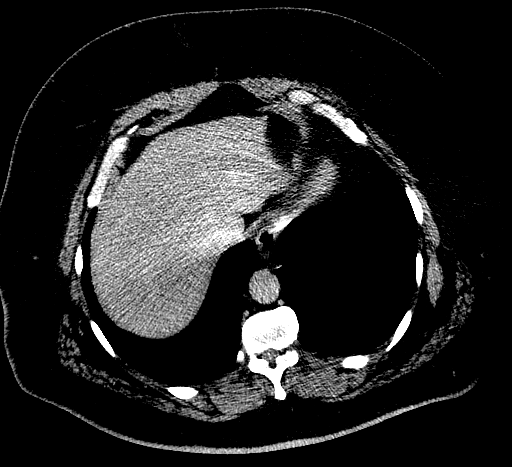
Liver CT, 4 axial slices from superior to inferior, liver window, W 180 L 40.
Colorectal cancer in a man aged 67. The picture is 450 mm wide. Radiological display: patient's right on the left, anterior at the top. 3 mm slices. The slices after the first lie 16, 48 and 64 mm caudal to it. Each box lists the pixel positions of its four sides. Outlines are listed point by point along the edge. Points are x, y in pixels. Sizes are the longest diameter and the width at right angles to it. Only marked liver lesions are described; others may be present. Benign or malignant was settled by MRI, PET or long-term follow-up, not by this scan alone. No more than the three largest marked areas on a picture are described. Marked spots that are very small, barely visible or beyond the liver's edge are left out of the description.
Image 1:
No liver lesion is outlined on this slice.
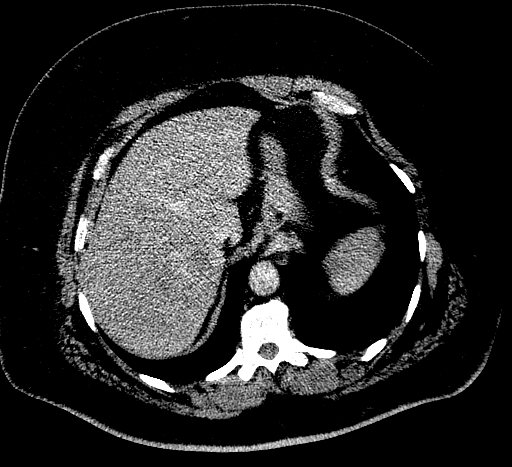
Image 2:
No focal lesion was marked in the liver shown.
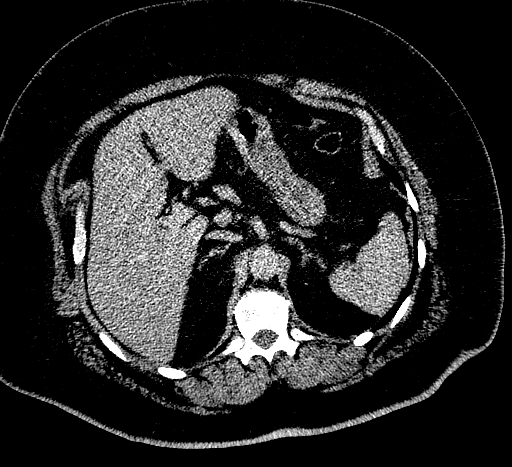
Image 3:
No focal liver lesion is marked on this slice.
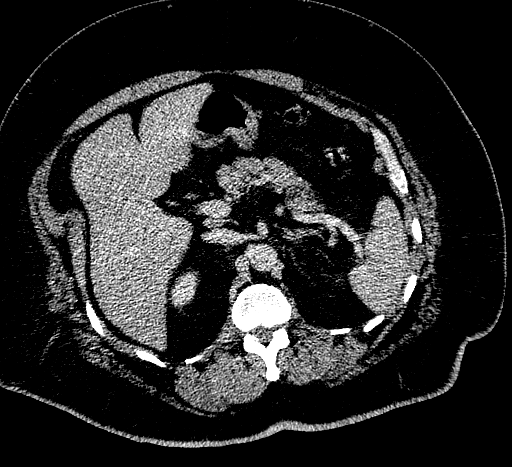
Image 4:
No focal lesion was marked in the liver shown.
Conclusion: No liver lesion was marked on any slice.